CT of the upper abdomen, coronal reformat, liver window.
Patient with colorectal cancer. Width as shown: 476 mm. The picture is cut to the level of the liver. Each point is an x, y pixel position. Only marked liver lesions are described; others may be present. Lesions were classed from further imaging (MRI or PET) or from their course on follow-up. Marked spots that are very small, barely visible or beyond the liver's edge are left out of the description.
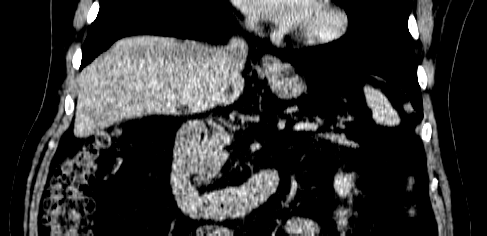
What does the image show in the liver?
At least three marked liver lesions are seen on this plane.
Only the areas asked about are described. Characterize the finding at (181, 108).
Markedly hypoattenuating focal lesion in the right lobe, in its inferior part, subcapsular, about 1.3 x 1.0 cm. It has about 70 HU lower attenuation than the background liver (10 versus 80 HU). It was classed as benign.
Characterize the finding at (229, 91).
Ovoid markedly hypoattenuating lesion in the liver, about 1.3 x 0.9 cm. It has about 60 HU lower attenuation than the background liver (10 versus 70 HU). It is well defined. It proved to be benign.
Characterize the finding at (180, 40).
Hypoattenuating focal lesion in the right hepatic lobe, subcapsular, about 0.6 x 0.4 cm. This plane passes through the posterior margin of the lesion. It is under 1 cm, too small to characterize on CT. On further imaging or long-term follow-up, it proved benign.